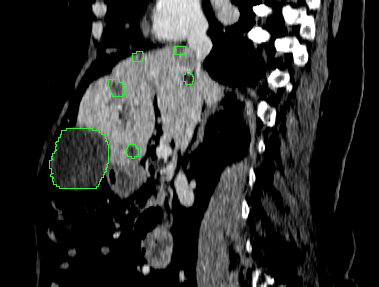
CT of the liver with intravenous contrast, portal venous phase, sagittal reconstruction, narrow liver window (level 70, width 160 HU).
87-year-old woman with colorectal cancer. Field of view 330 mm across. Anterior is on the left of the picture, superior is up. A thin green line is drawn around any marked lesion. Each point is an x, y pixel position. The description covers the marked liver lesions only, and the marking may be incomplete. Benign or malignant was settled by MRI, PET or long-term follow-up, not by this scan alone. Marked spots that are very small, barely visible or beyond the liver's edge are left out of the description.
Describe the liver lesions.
At least five marked liver lesions are seen on this plane.
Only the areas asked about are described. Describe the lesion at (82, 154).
Round markedly hypoattenuating lesion in the left liver lobe, extending to the liver capsule, about 54 x 54 mm. It measures about 20 HU relative to about 85 HU in the background liver. It proved to be malignant.
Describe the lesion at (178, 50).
Hypoattenuating lesion in the liver, about 8 x 5 mm. It is too small to characterize on this CT alone. On further imaging or long-term follow-up, it proved malignant.
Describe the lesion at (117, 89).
Oval hypoattenuating focal lesion in the left lobe, about 17 x 12 mm. It has about 40 HU lower attenuation than the background liver (45 versus 85 HU). It proved to be malignant.